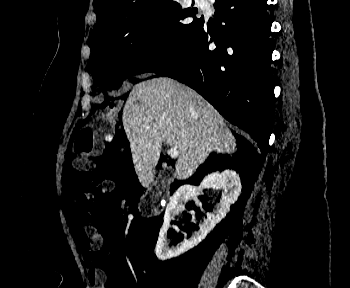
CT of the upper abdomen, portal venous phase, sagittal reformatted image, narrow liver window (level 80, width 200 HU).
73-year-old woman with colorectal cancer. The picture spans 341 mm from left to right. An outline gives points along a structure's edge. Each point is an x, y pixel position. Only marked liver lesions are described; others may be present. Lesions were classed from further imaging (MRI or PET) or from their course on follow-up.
A hypoattenuating lesion is seen in the liver; it measures about 8 x 3 mm on this plane. It is too small to characterize on this CT alone. Its outline runs through (134, 100) (139, 100) (141, 102) (134, 102) (133, 101). MRI, PET or follow-up imaging showed it to be benign.